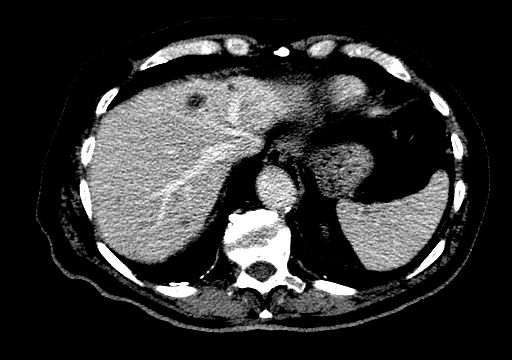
Liver CT, portal venous phase, axial image through the superior part of the liver, narrow liver window (level 70, width 150 HU).
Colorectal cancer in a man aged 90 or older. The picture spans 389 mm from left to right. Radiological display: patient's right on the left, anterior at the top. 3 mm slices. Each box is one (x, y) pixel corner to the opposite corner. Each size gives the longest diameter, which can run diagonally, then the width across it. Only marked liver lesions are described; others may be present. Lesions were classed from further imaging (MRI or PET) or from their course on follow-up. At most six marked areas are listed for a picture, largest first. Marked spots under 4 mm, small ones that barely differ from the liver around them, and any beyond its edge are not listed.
This slice shows at least four marked liver lesions. (1) Hypoattenuating lesion, 14 x 10 mm, in the liver, with the slice passing through its superior margin, within (187, 93) to (205, 107). (2) 8 x 5 mm hypoattenuating lesion in the left hepatic lobe, within (228, 82) to (236, 91). (3) Hypoattenuating lesion, 5 mm, in the right liver lobe, posteriorly, with the slice passing through its superior margin, within (184, 218) to (190, 224). (4) 5 mm hypoattenuating lesion in the right hepatic lobe, within (117, 197) to (121, 202). Lesions 2 and 4 are too small to characterize. Lesion 1's attenuation is about 20 HU; the background liver is about 95 HU. It is well defined. All of them were classed as benign.